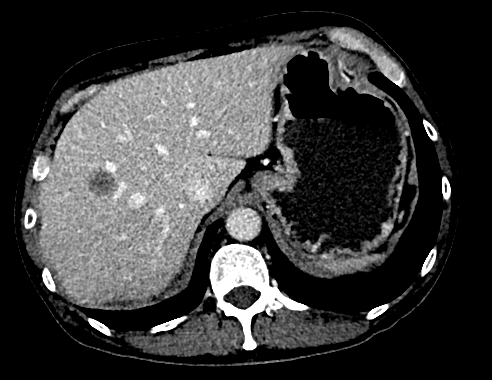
CT of the liver, portal venous phase, axial, coronal and sagittal views through a lesion, narrow liver window (level 80, width 180 HU).
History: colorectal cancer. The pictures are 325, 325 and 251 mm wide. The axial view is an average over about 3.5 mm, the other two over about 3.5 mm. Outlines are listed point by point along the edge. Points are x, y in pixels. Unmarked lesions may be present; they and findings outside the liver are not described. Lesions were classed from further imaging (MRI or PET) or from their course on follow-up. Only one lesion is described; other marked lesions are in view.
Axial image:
This slice shows a rounded hypoattenuating focal lesion of about 21 by 19 mm in the right lobe. It measures about 65 HU relative to about 105 HU in the background liver. Outline: 95,170 110,170 117,178 117,188 111,196 99,196 89,192 86,182 88,177.
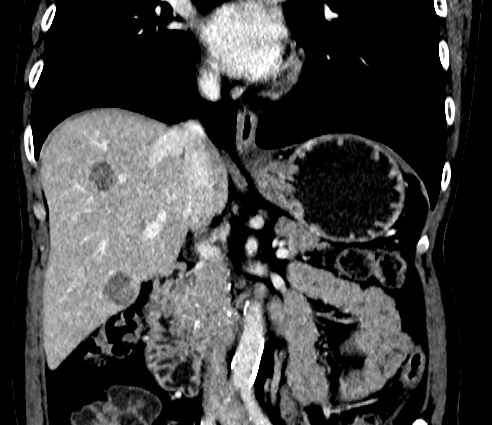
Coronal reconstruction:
20 by 16 mm. Outline: 99,162 109,162 111,165 113,173 113,177 111,179 112,184 109,185 107,190 97,190 96,187 93,186 93,180 89,179 91,164 98,164.
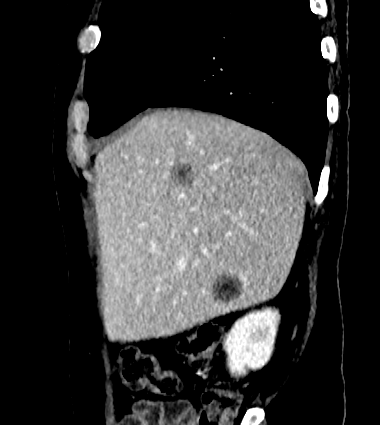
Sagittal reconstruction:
20 by 15 mm. Outline: 172,164 190,164 191,170 194,173 192,186 182,186 181,184 176,184 175,180 170,177 170,171 173,169.
Conclusion: The lesion has a longest axial diameter of 22 mm over all slices and a craniocaudal extent of 19 mm; its volume is about 3.8 mL.
Outcome: It was classed as malignant on MRI, PET or follow-up.